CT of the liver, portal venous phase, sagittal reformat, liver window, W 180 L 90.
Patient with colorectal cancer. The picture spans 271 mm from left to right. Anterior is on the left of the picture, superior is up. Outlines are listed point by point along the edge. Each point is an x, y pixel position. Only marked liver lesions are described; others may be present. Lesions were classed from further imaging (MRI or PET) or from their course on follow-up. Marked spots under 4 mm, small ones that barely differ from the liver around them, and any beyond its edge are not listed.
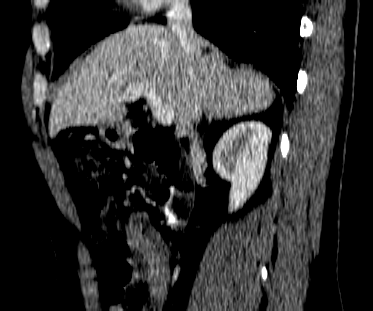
Findings: A hypoattenuating lesion is seen in the liver, subcapsular; it measures about 9 mm on this plane. It is too small to characterize on this CT alone. Outline: 203,44 210,44 210,46 212,47 211,54 202,54.
Summary: Hypoattenuating lesion in the liver, up to 9 mm here.
Outcome: On further imaging or long-term follow-up, it proved benign.